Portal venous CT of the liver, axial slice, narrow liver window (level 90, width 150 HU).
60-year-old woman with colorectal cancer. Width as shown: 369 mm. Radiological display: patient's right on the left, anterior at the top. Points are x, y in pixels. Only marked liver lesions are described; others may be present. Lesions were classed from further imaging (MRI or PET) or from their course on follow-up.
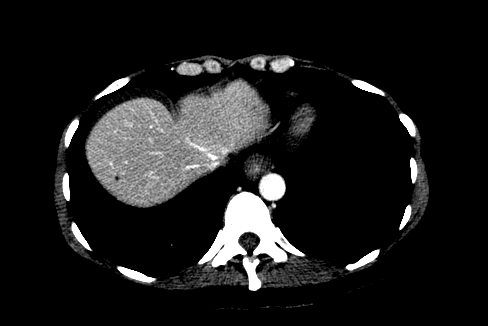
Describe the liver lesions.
Hypoattenuating lesion in the right liver lobe, near the dome, about 0.4 cm.
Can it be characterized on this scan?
It is too small to characterize on this CT alone.
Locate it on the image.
It lies at (117, 178).
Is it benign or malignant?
On further imaging or long-term follow-up, it proved benign.